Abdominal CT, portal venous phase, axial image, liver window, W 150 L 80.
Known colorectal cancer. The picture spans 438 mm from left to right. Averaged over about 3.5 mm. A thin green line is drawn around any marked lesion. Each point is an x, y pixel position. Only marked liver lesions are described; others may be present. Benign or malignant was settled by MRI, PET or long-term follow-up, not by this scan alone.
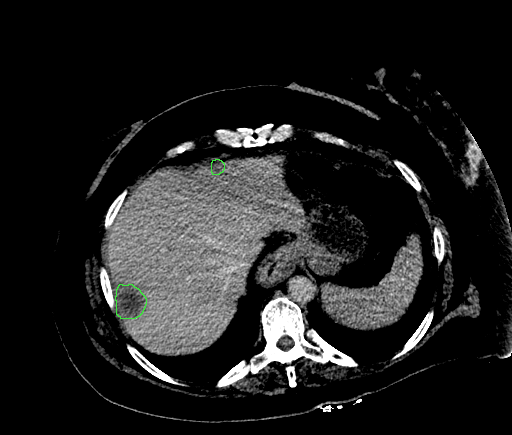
Findings: Two marked liver lesions are seen on this slice. (1) Rounded hypoattenuating lesion, 3.0 x 2.8 cm, in the right lobe, with the slice passing through its superior margin, at (130, 302). (2) 1.0 x 0.8 cm round mildly hypoattenuating lesion in the liver, about 55 HU, with the slice passing through its superior margin, at (217, 166). Lesion 1 has about 35 HU lower attenuation than the background liver (50 versus 85 HU).
IMPRESSION: Two liver lesions, the larger 3.0 cm on this slice.
Outcome: Both were classed as benign on MRI, PET or follow-up.